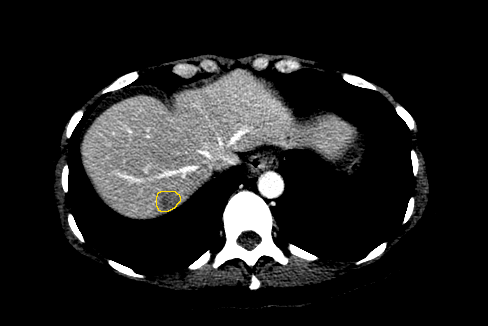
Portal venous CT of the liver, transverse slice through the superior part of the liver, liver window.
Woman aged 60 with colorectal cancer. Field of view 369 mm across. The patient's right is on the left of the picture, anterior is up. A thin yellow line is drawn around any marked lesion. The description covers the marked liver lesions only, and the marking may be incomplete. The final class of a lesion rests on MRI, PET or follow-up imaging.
FINDINGS: There is a hypoattenuating focal lesion in the right lobe, subcapsular, measuring about 18 x 14 mm. It measures about 70 HU relative to about 95 HU in the background liver.
Summary: Hypoattenuating focal lesion in the right lobe, 18 mm on this slice.
Outcome: MRI, PET or follow-up imaging showed it to be malignant.